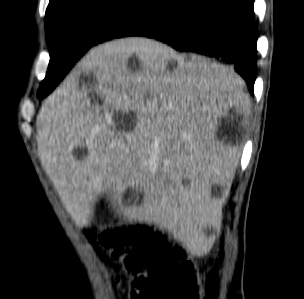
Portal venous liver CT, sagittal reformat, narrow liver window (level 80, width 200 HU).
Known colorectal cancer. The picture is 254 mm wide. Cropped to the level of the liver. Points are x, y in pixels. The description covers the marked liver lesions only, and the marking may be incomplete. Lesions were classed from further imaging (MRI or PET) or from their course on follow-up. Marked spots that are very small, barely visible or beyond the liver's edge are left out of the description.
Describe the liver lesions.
At least 11 marked liver lesions are seen on this plane.
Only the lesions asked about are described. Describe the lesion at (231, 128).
Oval heterogeneous lesion in the right lobe, about 35 by 26 mm. Most of it measures between 20 and 45 HU, relative to about 85 HU in the background liver. It proved malignant.
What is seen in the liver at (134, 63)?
Hypoattenuating lesion in the right lobe, about 16 by 13 mm. This is a plane through the left margin of the lesion. It has about 50 HU lower attenuation than the background liver (40 versus 90 HU). It proved malignant.
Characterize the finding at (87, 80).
Hypoattenuating lesion in the right hepatic lobe, about 35 by 18 mm. It measures about 50 HU relative to about 85 HU in the background liver. It was classed as malignant.